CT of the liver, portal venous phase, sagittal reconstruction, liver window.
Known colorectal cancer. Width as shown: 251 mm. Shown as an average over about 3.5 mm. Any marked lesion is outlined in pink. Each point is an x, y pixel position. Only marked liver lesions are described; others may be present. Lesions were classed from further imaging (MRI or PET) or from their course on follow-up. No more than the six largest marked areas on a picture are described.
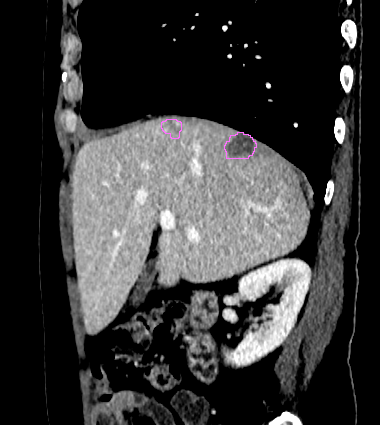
FINDINGS: This plane shows two marked liver lesions. (1) Hypoattenuating lesion, 20 x 16 mm, in the right hepatic lobe, subcapsular, at (240, 146). (2) 11 x 8 mm mildly hypoattenuating focal lesion in the right hepatic lobe, about 85 HU, with the plane passing through its left margin, at (171, 126). Lesion 1 has about 40 HU lower attenuation than the background liver (55 versus 95 HU).
Impression: Two liver lesions in the right lobe, the larger 20 mm on this plane.
Outcome: On further imaging or long-term follow-up, both proved malignant.